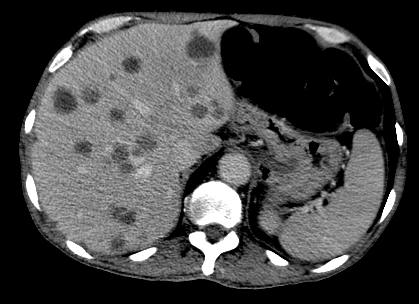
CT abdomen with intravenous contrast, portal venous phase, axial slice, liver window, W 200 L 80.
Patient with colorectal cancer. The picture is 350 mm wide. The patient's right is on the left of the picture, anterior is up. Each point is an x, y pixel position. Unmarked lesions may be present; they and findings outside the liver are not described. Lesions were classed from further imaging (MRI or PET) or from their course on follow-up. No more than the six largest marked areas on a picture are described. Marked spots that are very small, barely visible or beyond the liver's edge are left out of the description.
Description: Numerous liver lesions are marked on this slice. (1) Rounded hypoattenuating lesion, 27 by 24 mm, in the left hepatic lobe, at (199, 48). (2) Hypoattenuating lesion, 24 by 19 mm, about 35 HU, in the right liver lobe, at (64, 101). (3) 24 by 15 mm ovoid heterogeneous focal lesion in the right liver lobe, mostly 30 to 55 HU, at (119, 214). (4) 26 by 14 mm hypoattenuating focal lesion in the right liver lobe, about 50 HU, at (121, 156). (5) Hypoattenuating lesion, 20 by 13 mm, about 55 HU, in the liver, at (146, 143). (6) 15 by 13 mm rounded hypoattenuating lesion in the right liver lobe, about 50 HU, at (91, 96). Lesion 1's attenuation is about 35 HU; the background liver is about 90 HU.
Conclusion: Multiple liver lesions in both lobes, up to 27 mm here.
Final class: All of them were malignant.